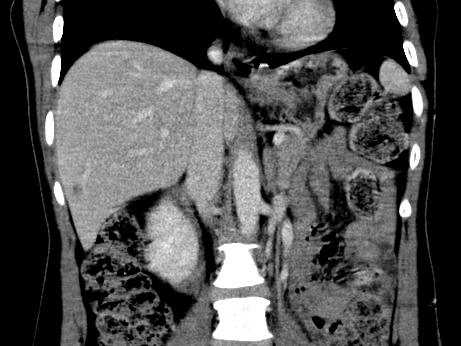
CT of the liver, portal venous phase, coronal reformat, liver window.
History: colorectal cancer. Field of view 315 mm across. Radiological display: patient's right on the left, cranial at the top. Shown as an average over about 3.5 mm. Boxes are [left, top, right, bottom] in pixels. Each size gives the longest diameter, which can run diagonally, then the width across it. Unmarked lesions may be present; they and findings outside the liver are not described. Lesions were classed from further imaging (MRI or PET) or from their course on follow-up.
- Findings: There is a hypoattenuating lesion in the right liver lobe, measuring about 8 by 5 mm.
- Appearance: It is too small to characterize on this CT alone.
- Position: It lies within [72, 185, 83, 191].
- Impression: Hypoattenuating lesion in the right liver lobe, up to 8 mm here.
- Outcome: On further imaging or long-term follow-up, it proved benign.